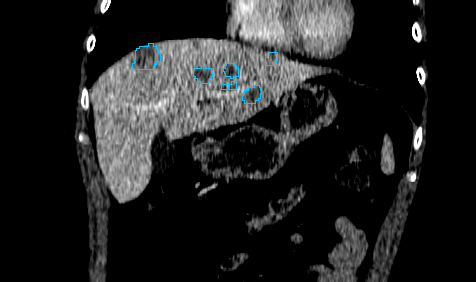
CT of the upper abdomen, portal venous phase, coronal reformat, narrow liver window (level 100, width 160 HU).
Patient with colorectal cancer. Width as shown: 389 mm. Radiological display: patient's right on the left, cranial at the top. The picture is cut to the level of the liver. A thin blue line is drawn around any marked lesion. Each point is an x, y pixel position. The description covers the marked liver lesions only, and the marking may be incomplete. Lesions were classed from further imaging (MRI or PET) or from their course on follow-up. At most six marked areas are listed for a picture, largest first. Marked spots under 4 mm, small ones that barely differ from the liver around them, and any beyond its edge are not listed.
At least five marked areas are seen in the liver on this plane. Areas 2 and 4 are parts of one outlined lesion. (1) Hypoattenuating lesion, 2.6 x 2.0 cm, in the liver, subcapsular, at (146, 57). (2) 1.7 x 1.1 cm hypoattenuating lesion in the left lobe, about 60 HU, with the plane passing through its anterior margin, at (253, 94). (3) Hypoattenuating lesion, 1.5 x 1.2 cm, about 60 HU, in the liver, at (203, 75). (4) 1.2 x 1.0 cm hypoattenuating lesion in the left lobe, about 50 HU, with the plane passing through its anterior margin, at (230, 70). (5) 0.5 x 0.3 cm hypoattenuating lesion in the left lobe, at (233, 86). Area 5 is too small to characterize on this CT alone. Area 1 measures about 70 HU relative to about 105 HU in the background liver. MRI, PET or follow-up imaging showed all of them to be benign.